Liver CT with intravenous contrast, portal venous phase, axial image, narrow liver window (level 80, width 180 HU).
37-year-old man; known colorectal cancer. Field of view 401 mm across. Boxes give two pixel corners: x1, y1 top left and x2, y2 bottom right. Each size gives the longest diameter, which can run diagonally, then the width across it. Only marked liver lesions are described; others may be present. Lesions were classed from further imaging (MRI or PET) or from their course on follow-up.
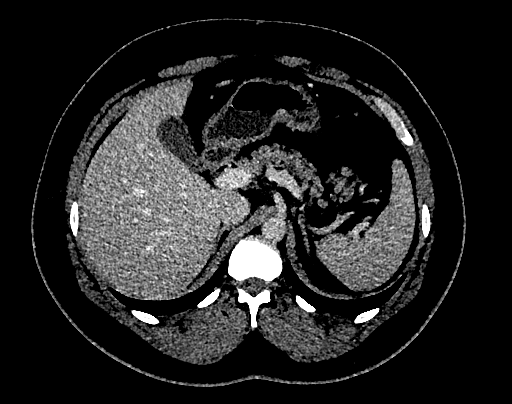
Description: No liver lesion is outlined on this slice.